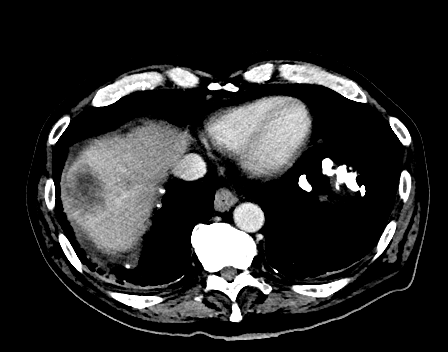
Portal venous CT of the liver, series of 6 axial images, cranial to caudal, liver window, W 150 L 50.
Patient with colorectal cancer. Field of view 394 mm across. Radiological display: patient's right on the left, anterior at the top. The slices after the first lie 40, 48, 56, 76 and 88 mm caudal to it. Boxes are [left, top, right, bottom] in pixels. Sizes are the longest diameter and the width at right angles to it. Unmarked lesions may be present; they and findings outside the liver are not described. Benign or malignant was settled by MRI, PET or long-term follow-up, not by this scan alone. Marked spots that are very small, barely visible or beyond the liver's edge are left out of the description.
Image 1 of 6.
There is a heterogeneous mass in the right hepatic lobe, near the hepatic dome, measuring about 46 x 35 mm. This slice passes through the superior margin of the lesion. Its attenuation varies from about 20 to 45 HU, relative to about 70 HU in the background liver. It lies within [72, 163, 107, 213].
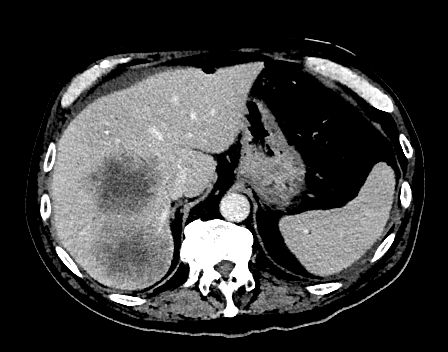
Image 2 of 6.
This slice shows two marked areas that are joined on neighboring slices. (1) 70 x 55 mm heterogeneous lesion in the right lobe, within [90, 220, 168, 281]. (2) Heterogeneous mass lesion, 69 x 57 mm, mostly 25 to 50 HU, in the right lobe, within [89, 153, 160, 215]. Most of part 1 measures between 30 and 60 HU, relative to about 70 HU in the background liver.
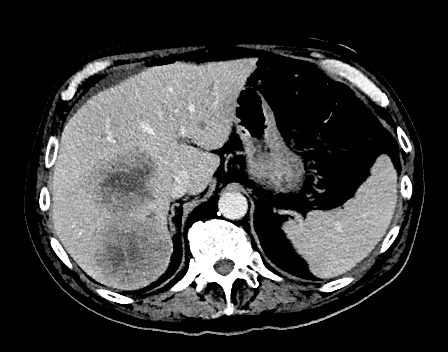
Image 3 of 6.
Two marked liver lesions are seen on this slice. (1) Heterogeneous mass, 123 x 85 mm, mainly in the right lobe, within [84, 147, 169, 284]. (2) 8 mm hypoattenuating focal lesion in the left liver lobe, within [198, 121, 206, 128]. Most of lesion 1 measures between 30 and 60 HU, relative to about 75 HU in the background liver.
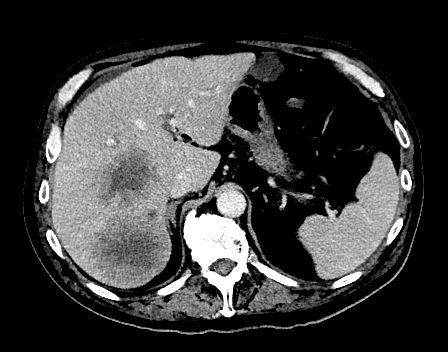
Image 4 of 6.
This slice shows two marked areas that are joined on neighboring slices. (1) 71 x 59 mm heterogeneous lesion in the right hepatic lobe, within [95, 208, 166, 280]. (2) 62 x 48 mm heterogeneous mass lesion mainly in the right lobe, mostly 30 to 60 HU, within [98, 144, 159, 207]. Part 1 measures mostly 30 to 55 HU, relative to about 70 HU in the background liver.
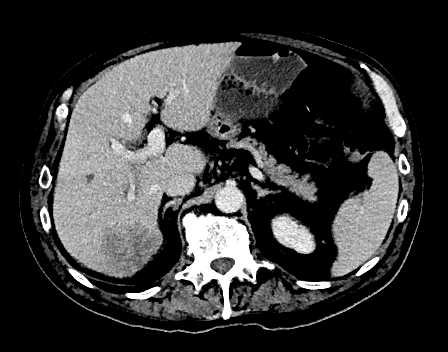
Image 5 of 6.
A hypoattenuating lesion is seen in the right hepatic lobe, posteriorly; it measures about 52 x 42 mm on this slice. This slice passes through the inferior margin of the lesion. It has about 20 HU lower attenuation than the background liver (50 versus 70 HU). It lies within [100, 222, 156, 273].
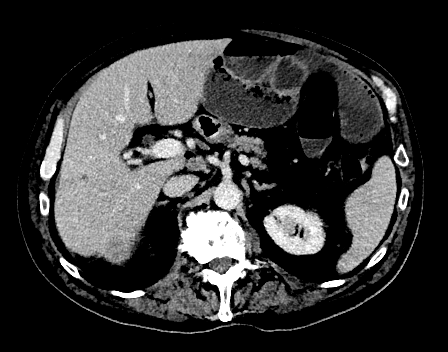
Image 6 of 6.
There is a round mildly hypoattenuating lesion in the right liver lobe, posteriorly, measuring about 21 x 18 mm. This slice passes through the inferior margin of the lesion. It measures about 55 HU relative to about 70 HU in the background liver. Its bounding box is [103, 240, 126, 259].
Impression: The scan shows two marked liver lesions, one in each lobe. The larger has a longest axial diameter of 124 mm over all slices and a craniocaudal extent of 104 mm; its volume is about 330 mL.
Outcome: MRI, PET or follow-up imaging showed both to be malignant.